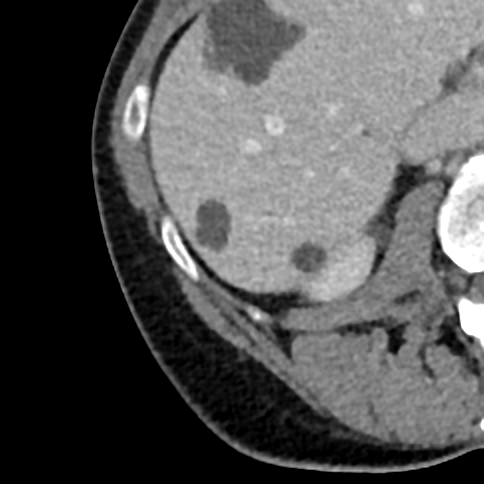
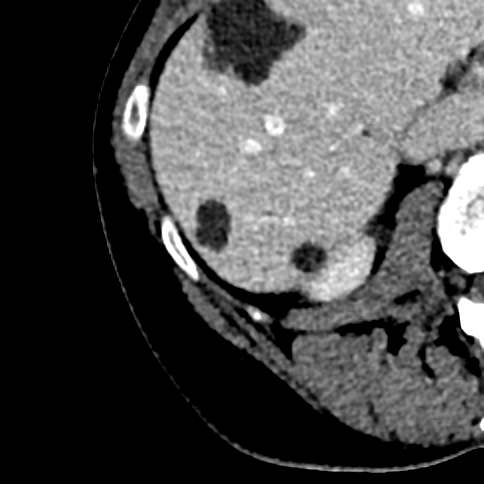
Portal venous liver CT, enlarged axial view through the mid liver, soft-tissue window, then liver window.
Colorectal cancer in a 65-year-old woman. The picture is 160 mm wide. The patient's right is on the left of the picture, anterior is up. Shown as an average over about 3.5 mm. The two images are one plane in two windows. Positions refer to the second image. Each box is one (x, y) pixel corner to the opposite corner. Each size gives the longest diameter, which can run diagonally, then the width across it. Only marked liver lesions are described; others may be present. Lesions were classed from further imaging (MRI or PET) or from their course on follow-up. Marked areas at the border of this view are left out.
Description: At least two marked liver lesions are seen on this slice. (1) 1.7 x 1.2 cm oval markedly hypoattenuating focal lesion in the right liver lobe, posteriorly, within (198, 202) to (231, 251). (2) 1.0 x 0.7 cm oval markedly hypoattenuating focal lesion in the right lobe, posteriorly, about 5 HU, within (292, 246) to (323, 269). Lesion 1's attenuation is about 15 HU; the background liver is about 115 HU. Its margin is well defined.
IMPRESSION: Multiple liver lesions in the right lobe, up to 1.7 cm here.
Outcome: Both proved benign.